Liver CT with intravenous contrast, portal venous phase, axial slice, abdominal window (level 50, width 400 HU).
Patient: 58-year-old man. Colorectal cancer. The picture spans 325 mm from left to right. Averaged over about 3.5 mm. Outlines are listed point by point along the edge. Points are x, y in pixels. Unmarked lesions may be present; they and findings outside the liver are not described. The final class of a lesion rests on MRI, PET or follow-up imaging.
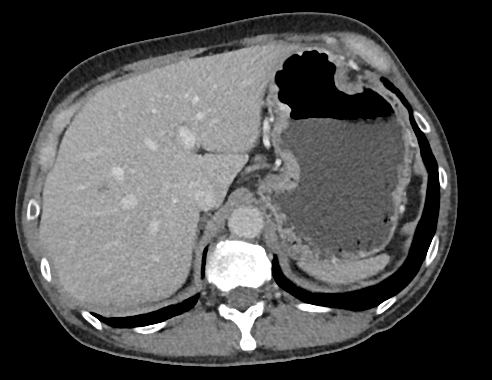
Liver: Hypoattenuating lesion in the right lobe, about 11 x 9 mm. This slice passes through the inferior margin of the lesion. Its attenuation is about 70 HU; the background liver is about 105 HU. Its outline runs through (100, 179) (102, 181) (104, 179) (109, 181) (107, 184) (109, 190) (102, 194) (96, 191) (96, 183).
Summary: Hypoattenuating lesion in the right lobe, 11 mm on this slice.
Outcome: It was classed as malignant on MRI, PET or follow-up.